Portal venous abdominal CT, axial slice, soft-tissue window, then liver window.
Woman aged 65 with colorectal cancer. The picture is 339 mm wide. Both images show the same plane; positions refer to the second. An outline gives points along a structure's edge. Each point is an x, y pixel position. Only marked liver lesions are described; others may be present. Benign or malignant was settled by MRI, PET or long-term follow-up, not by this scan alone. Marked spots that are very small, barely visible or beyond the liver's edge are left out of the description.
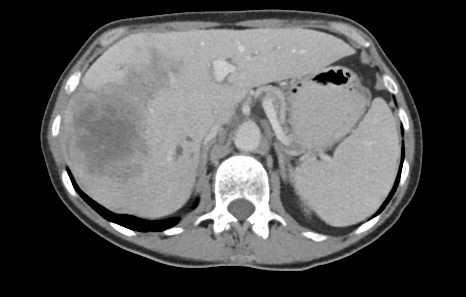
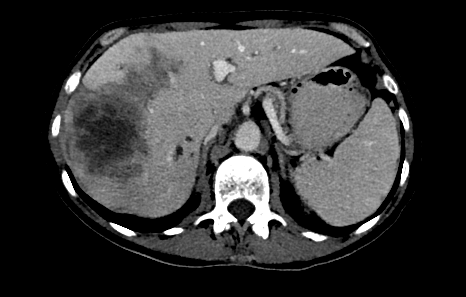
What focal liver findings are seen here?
One marked liver lesion is cut in two separate parts on this slice. (1) 64 by 53 mm heterogeneous mass lesion in the right hepatic lobe, outline (107, 96) (129, 109) (135, 109) (134, 123) (146, 146) (146, 154) (136, 151) (115, 165) (119, 170) (135, 167) (126, 178) (112, 175) (113, 169) (110, 167) (102, 172) (89, 171) (76, 146) (73, 117) (80, 105) (100, 101). (2) 22 by 13 mm hypoattenuating focal lesion in the liver, about 80 HU, outline (163, 58) (166, 59) (169, 63) (176, 64) (177, 72) (170, 73) (168, 75) (168, 82) (166, 86) (162, 88) (159, 85) (159, 68) (162, 64).
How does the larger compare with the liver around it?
Part 1 measures mostly 25 to 55 HU, relative to about 85 HU in the adjacent liver.
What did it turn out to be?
Malignant lesion.